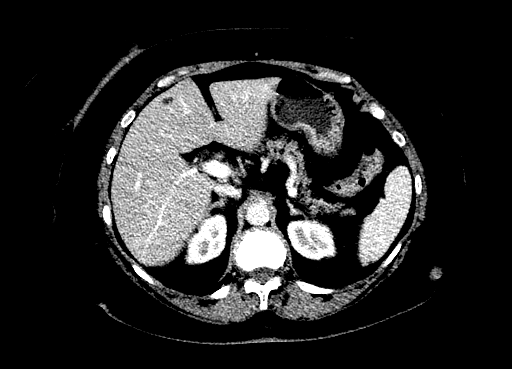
CT abdomen with intravenous contrast, axial, coronal and sagittal views through a lesion, narrow liver window (level 40, width 150 HU).
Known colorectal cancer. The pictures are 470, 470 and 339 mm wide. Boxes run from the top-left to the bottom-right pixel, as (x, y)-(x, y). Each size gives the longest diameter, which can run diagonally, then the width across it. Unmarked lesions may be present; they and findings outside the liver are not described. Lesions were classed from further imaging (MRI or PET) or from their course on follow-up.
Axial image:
An ovoid markedly hypoattenuating focal lesion is seen in the liver; it measures about 13 x 9 mm on this slice. It measures about 10 HU relative to about 70 HU in the background liver. It is well circumscribed. Its bounding box is (161, 96)-(174, 106).
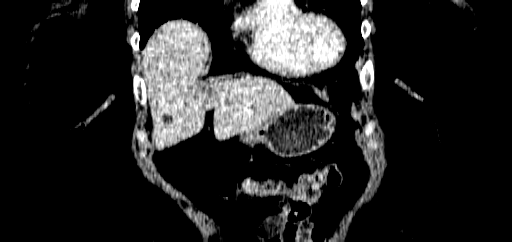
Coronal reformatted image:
13 x 7 mm. Position: (162, 115)-(174, 121).
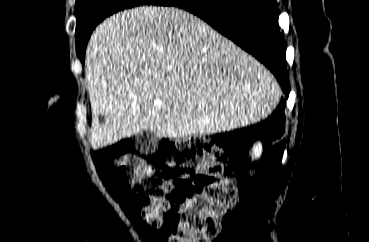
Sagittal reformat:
9 x 7 mm. Its bounding box is (97, 115)-(105, 121).
IMPRESSION: Over all its slices, the lesion spans 14 mm transverse, 11 mm anteroposterior and 6 mm craniocaudal, volume about 0.47 mL.
Final classification: Benign.